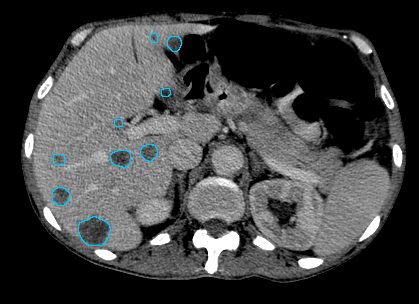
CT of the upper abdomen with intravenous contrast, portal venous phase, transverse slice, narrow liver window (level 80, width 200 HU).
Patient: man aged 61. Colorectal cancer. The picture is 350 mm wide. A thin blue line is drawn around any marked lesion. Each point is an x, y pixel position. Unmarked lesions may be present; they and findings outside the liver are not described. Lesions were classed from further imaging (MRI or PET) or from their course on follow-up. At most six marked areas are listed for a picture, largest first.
Findings: This slice shows nine marked liver lesions. (1) Rounded hypoattenuating lesion, 26 by 24 mm, in the right hepatic lobe, at (94, 231). (2) 17 by 13 mm hypoattenuating focal lesion in the right lobe, at (122, 158). (3) Round hypoattenuating lesion, 14 by 14 mm, in the right hepatic lobe, at (60, 196). (4) Hypoattenuating lesion, 13 by 13 mm, in the right hepatic lobe, at (148, 152). (5) 10 by 9 mm hypoattenuating lesion in the left liver lobe, subcapsular, with the slice passing through its inferior margin, at (174, 42). (6) 8 mm hypoattenuating lesion in the right lobe, at (58, 159). Lesion 6 is too small to characterize on this CT alone. Lesion 1's attenuation is about 30 HU; the background liver is about 85 HU.
Summary: Multiple liver lesions in both lobes, up to 26 mm here. All are hypoattenuating to the liver.
Outcome: All of them were classed as malignant on MRI, PET or follow-up.